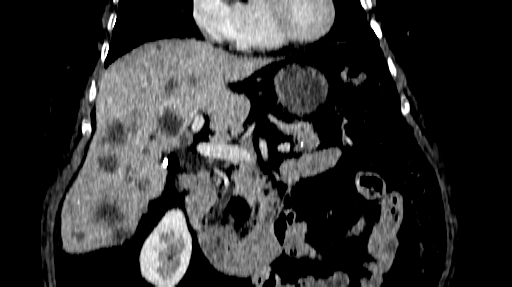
Portal venous liver CT, coronal reformat, narrow liver window (level 70, width 160 HU).
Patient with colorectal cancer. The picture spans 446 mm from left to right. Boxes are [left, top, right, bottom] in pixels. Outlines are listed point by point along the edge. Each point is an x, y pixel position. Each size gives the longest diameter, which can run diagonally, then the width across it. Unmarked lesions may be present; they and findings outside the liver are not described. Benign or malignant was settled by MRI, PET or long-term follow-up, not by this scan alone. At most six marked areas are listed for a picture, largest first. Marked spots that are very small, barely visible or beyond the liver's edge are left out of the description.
Liver: This plane shows many marked lesions scattered through the liver. (1) 42 by 27 mm heterogeneous mass in the right hepatic lobe, outline 105,197 108,197 109,200 116,200 119,204 121,204 124,214 121,224 128,225 130,227 130,231 128,231 118,242 113,238 112,227 108,226 107,224 102,224 96,219 96,204 101,200 104,200. (2) 43 by 22 mm heterogeneous lesion in the right hepatic lobe, mostly 30 to 60 HU, outline 134,108 137,108 138,110 136,128 131,130 129,134 126,135 124,141 121,141 120,144 118,141 102,141 103,135 105,135 107,132 109,122 114,122 115,119 118,119 119,122 126,122 129,124 130,115. (3) Hypoattenuating focal lesion, 25 by 22 mm, in the liver, within [158, 108, 181, 134]. (4) 19 by 17 mm hypoattenuating focal lesion in the right hepatic lobe, within [98, 152, 118, 171]. (5) Rounded hypoattenuating focal lesion, 13 by 12 mm, in the right liver lobe, within [137, 177, 150, 190]. (6) 15 by 11 mm hypoattenuating focal lesion in the liver, within [164, 78, 177, 93]. Lesion 1's attenuation varies from about 25 to 50 HU, relative to about 75 HU in the background liver.
Summary: Multiple liver lesions, up to 43 mm here.
Result of further work-up: Lesions 1, 2, 4, 5 and 6 were malignant; lesion 3 was benign.